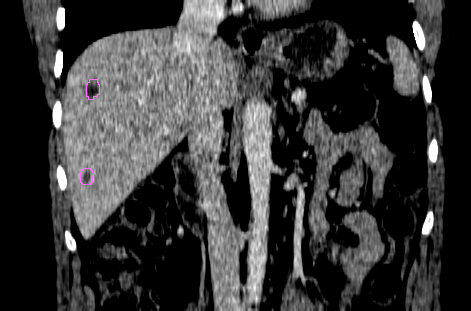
CT abdomen, portal venous phase, coronal reconstruction, narrow liver window (level 90, width 180 HU).
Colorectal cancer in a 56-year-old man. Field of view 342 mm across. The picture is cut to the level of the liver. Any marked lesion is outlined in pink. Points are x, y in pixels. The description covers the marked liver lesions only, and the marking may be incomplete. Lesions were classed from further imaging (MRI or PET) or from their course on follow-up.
Description: Two focal liver lesions are marked on this plane. (1) 14 by 9 mm ovoid hypoattenuating lesion in the right hepatic lobe, at (92, 88). (2) Hypoattenuating focal lesion, 9 by 6 mm, in the right hepatic lobe, inferiorly, at (86, 175). Lesion 1's attenuation is about 25 HU; the background liver is about 100 HU. It is well defined.
Conclusion: Two liver lesions in the right lobe, the larger 14 mm on this plane.
Final classification: Both proved benign.